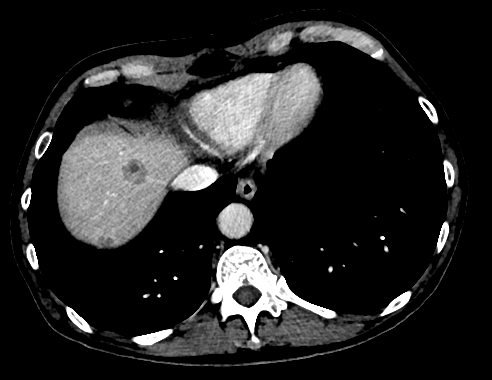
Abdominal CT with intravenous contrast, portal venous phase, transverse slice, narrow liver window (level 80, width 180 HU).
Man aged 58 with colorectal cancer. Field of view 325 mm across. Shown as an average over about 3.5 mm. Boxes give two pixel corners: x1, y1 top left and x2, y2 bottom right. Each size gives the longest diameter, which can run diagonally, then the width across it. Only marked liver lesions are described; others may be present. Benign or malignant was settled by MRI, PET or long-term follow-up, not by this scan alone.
- Findings: Two focal liver lesions are marked on this slice. (1) 2.1 x 1.9 cm rounded heterogeneous lesion in the right lobe, within x1=120 y1=156 x2=151 y2=184. (2) 1.3 x 1.0 cm hypoattenuating focal lesion in the right hepatic lobe, subcapsular, about 65 HU, within x1=97 y1=234 x2=115 y2=248.
- Appearance: Lesion 1 measures mostly 60 to 90 HU, relative to about 105 HU in the background liver.
- Impression: Two liver lesions in the right lobe, the larger 2.1 cm on this slice.
- Outcome: MRI, PET or follow-up imaging showed both to be malignant.